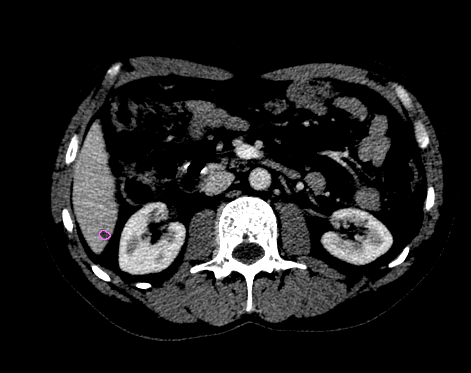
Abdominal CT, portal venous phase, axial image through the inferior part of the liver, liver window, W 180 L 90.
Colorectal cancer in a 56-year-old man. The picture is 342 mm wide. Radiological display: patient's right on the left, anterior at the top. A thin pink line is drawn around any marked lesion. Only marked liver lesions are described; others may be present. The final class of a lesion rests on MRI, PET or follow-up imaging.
{"findings": "Hypoattenuating lesion in the right hepatic lobe, in its inferior part, posteriorly, about 4 mm.", "appearance": "It is under 1 cm, too small to characterize on CT.", "impression": "Hypoattenuating lesion in the right hepatic lobe, 4 mm on this slice.", "outcome": "MRI, PET or follow-up imaging showed it to be benign."}